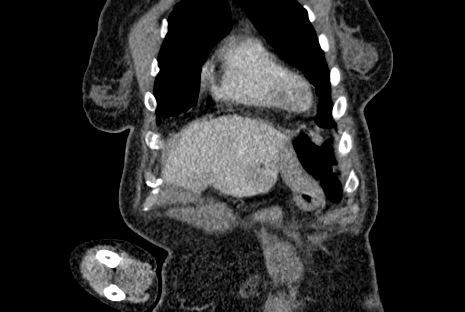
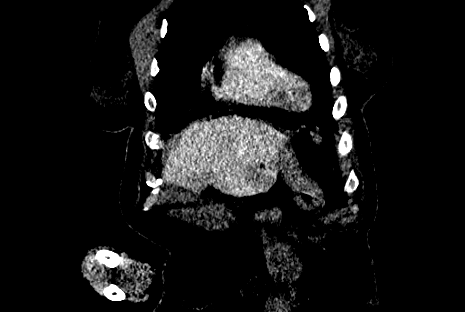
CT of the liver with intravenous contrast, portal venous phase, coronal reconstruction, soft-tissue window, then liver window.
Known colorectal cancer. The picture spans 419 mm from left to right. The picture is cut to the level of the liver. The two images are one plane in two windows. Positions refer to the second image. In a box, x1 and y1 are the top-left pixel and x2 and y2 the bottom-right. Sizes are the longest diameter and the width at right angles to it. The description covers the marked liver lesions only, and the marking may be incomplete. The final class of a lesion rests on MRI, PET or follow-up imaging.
Description: This plane shows a hypoattenuating mass of about 30 x 22 mm in the left lobe. Its attenuation is about 80 HU; the background liver is about 105 HU. Location on the image: x1=244 y1=163 x2=273 y2=189.
IMPRESSION: Hypoattenuating mass in the left lobe, up to 30 mm here.
Outcome: It was classed as malignant on MRI, PET or follow-up.